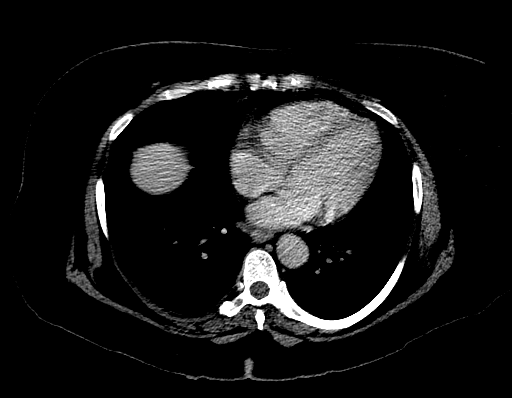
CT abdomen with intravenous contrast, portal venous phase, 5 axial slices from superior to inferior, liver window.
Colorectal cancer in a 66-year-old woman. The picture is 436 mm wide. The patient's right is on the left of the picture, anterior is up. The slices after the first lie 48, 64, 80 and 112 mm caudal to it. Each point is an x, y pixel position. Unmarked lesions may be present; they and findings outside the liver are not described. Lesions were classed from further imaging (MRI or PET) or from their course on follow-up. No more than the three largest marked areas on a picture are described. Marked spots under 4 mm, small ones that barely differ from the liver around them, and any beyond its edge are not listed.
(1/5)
No focal lesion was marked in the liver shown.
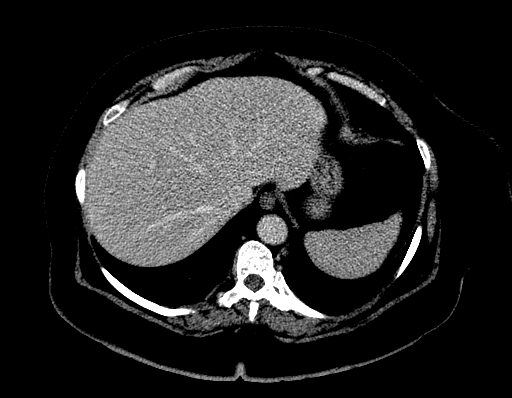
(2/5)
No focal liver lesion is marked on this slice.
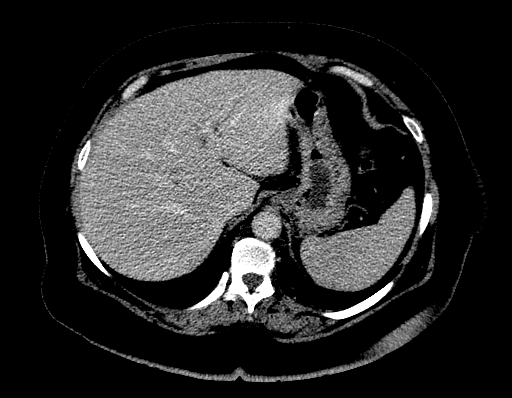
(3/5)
No liver lesion is outlined on this slice.
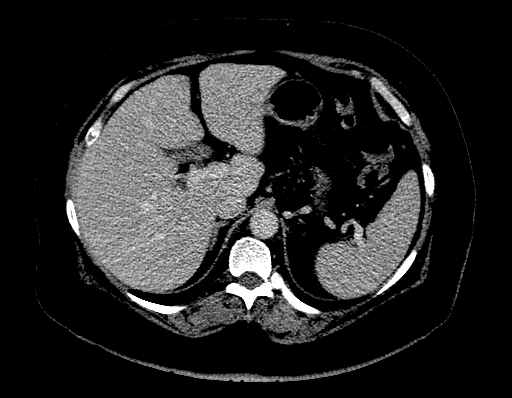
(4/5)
No focal lesion was marked in the liver shown.
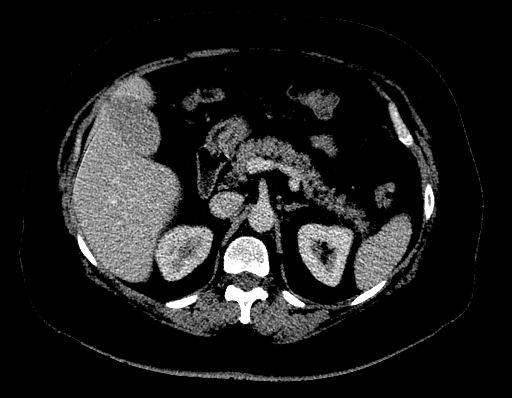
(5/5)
No focal lesion was marked in the liver shown.
IMPRESSION: No liver lesion was marked on any slice.